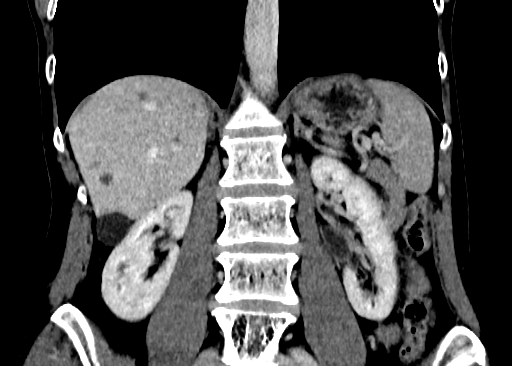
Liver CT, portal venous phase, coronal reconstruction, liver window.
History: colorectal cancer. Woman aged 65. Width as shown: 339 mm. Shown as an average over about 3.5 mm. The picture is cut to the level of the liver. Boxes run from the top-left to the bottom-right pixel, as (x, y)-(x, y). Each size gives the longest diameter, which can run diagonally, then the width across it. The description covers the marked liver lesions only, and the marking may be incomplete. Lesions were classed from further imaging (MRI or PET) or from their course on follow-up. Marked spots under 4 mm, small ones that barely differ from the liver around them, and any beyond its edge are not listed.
- Findings: This plane shows at least three marked liver lesions. (1) Markedly hypoattenuating focal lesion, 2.6 x 2.1 cm, in the right hepatic lobe, inferiorly, subcapsular, within (97, 212)-(130, 245). (2) 0.9 x 0.7 cm hypoattenuating lesion in the right lobe, with the plane passing through its anterior margin, within (100, 172)-(112, 182). (3) 0.5 cm hypoattenuating lesion in the right lobe, within (93, 159)-(99, 164). Lesion 3 is too small to characterize on this CT alone.
- Appearance: Lesion 1 measures about 5 HU relative to about 115 HU in the background liver. It is well circumscribed.
- Impression: Multiple liver lesions in the right lobe, up to 2.6 cm here. All are hypoattenuating to the liver.
- Outcome: All of them were benign.